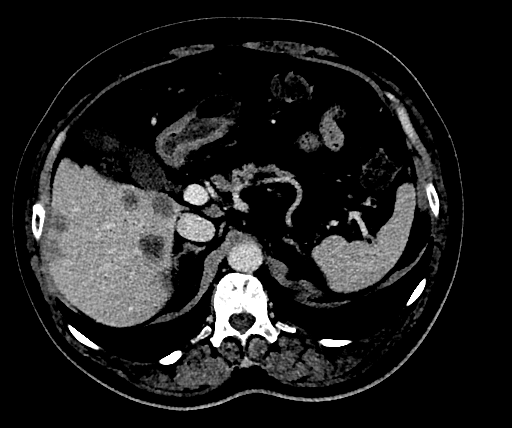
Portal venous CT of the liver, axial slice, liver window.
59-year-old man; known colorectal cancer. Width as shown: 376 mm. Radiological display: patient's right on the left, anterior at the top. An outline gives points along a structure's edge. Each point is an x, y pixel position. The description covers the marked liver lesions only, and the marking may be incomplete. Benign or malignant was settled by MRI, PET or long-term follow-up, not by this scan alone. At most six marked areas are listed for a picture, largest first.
Liver: Six marked areas are seen in the liver on this slice. Some of them join outside this slice. (1) Round hypoattenuating focal lesion, 2.1 x 2.0 cm, in the right liver lobe, outline (150, 234) (161, 235) (165, 243) (162, 257) (156, 261) (145, 258) (139, 247) (140, 239). (2) Hypoattenuating lesion, 2.0 x 1.5 cm, about 45 HU, in the liver, subcapsular, outline (160, 195) (168, 197) (173, 201) (173, 217) (165, 217) (154, 212) (153, 199). (3) 1.6 x 1.3 cm hypoattenuating focal lesion in the right liver lobe, about 55 HU, outline (56, 210) (62, 212) (69, 221) (65, 231) (57, 231) (51, 227) (51, 217). (4) 1.4 x 1.2 cm round hypoattenuating lesion in the right hepatic lobe, about 45 HU, outline (130, 190) (136, 194) (139, 198) (139, 202) (135, 208) (126, 209) (123, 202) (123, 195) (125, 192). (5) 1.5 x 1.1 cm oval mildly hypoattenuating focal lesion in the right hepatic lobe, about 60 HU, outline (55, 238) (59, 242) (62, 254) (59, 257) (50, 258) (48, 256) (48, 245). (6) Hypoattenuating focal lesion, 1.7 x 0.8 cm, about 40 HU, in the right lobe, posteriorly, subcapsular, outline (169, 267) (168, 274) (171, 281) (171, 286) (169, 289) (166, 289) (162, 286) (162, 281) (159, 273) (160, 271) (163, 271). Area 1 has about 50 HU lower attenuation than the background liver (30 versus 80 HU).
Impression: Multiple liver lesions, up to 2.1 cm here. All are hypoattenuating to the liver.
Final class: All of them proved malignant.